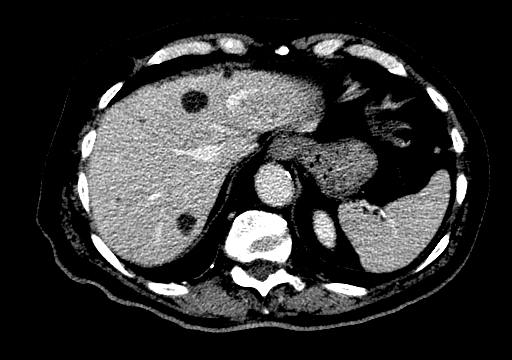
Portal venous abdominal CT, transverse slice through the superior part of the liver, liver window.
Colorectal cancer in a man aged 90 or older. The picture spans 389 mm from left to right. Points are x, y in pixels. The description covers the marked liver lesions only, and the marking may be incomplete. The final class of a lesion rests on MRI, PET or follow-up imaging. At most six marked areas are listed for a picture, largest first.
This slice shows four marked liver lesions. (1) 21 by 18 mm rounded markedly hypoattenuating focal lesion in the liver, at (193, 101). (2) 19 by 16 mm rounded markedly hypoattenuating focal lesion in the right liver lobe, posteriorly, at (186, 222). (3) 5 mm hypoattenuating focal lesion in the left lobe, at (228, 74). (4) 6 by 4 mm hypoattenuating lesion in the right lobe, at (142, 121). Lesions 3 and 4 are too small to characterize. Lesion 1 measures about 10 HU relative to about 95 HU in the background liver. It is well circumscribed. All of them proved to be benign.